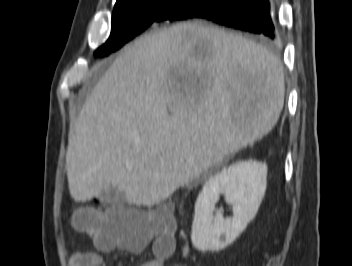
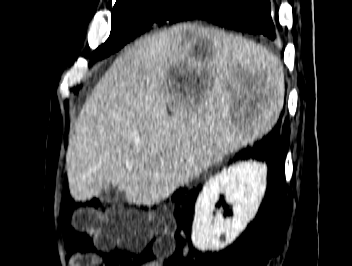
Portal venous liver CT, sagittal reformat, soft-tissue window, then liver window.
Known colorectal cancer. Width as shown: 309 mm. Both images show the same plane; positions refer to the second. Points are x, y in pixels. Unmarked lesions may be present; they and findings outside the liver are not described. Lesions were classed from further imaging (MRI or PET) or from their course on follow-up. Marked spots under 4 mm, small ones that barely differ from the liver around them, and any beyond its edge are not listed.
{"findings": "This plane shows three marked areas that are joined on neighboring planes. (1) 69 x 45 mm mildly hypoattenuating mass lesion in the right lobe, at (250, 95). (2) Heterogeneous mass lesion, 56 x 47 mm, mostly 30 to 55 HU, in the right hepatic lobe, at (188, 86). (3) Hypoattenuating mass lesion, 38 x 26 mm, in the right hepatic lobe, at (202, 49).", "appearance": "Part 1 has about 15 HU lower attenuation than the background liver (55 versus 70 HU).", "outcome": "On further imaging or long-term follow-up, the lesion proved malignant."}